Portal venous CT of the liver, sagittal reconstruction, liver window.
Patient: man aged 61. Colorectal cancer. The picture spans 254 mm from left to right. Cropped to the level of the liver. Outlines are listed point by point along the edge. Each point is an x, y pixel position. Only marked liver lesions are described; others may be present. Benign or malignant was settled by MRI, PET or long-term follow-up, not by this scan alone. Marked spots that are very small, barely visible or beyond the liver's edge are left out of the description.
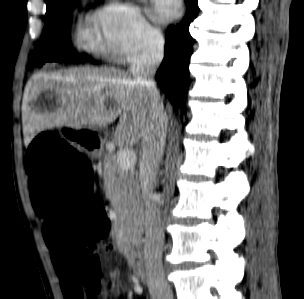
- Findings: At least two marked liver lesions are seen on this plane. (1) 26 by 21 mm hypoattenuating lesion in the left hepatic lobe, outline (47, 89) (56, 91) (60, 100) (60, 104) (58, 105) (55, 111) (37, 111) (30, 104) (30, 100) (36, 98) (39, 95) (40, 91) (46, 91). (2) 13 by 12 mm round hypoattenuating focal lesion in the left liver lobe, outline (107, 96) (113, 96) (114, 98) (117, 98) (118, 104) (115, 109) (108, 109) (106, 107) (104, 100).
- Appearance: Lesion 1's attenuation is about 35 HU; the background liver is about 85 HU.
- Impression: Multiple liver lesions in the left lobe, up to 26 mm here.
- Outcome: Both were classed as malignant on MRI, PET or follow-up.